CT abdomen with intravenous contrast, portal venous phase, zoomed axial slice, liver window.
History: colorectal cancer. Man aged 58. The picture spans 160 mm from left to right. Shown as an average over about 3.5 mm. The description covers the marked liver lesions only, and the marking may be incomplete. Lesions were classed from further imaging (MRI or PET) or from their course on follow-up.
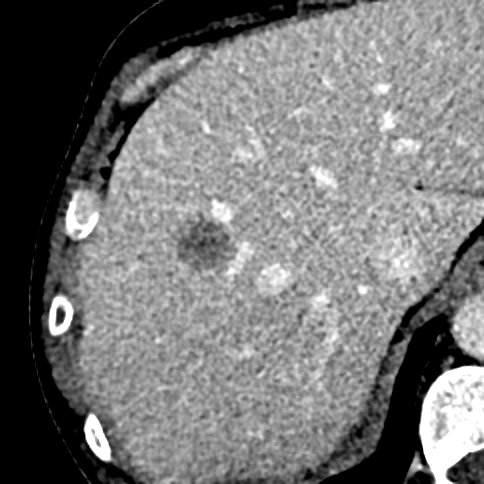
- Findings: This slice shows a hypoattenuating focal lesion of about 21 x 19 mm in the right liver lobe.
- Appearance: Its attenuation is about 65 HU; the background liver is about 105 HU.
- Impression: Hypoattenuating focal lesion in the right liver lobe, 21 mm on this slice.
- Outcome: It was classed as malignant on MRI, PET or follow-up.